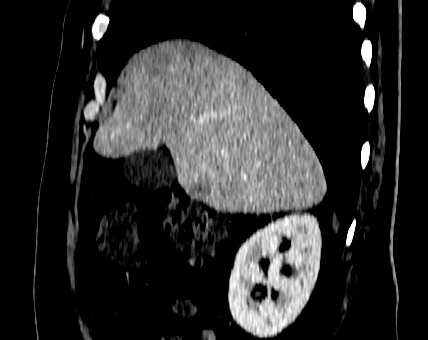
CT abdomen with intravenous contrast, portal venous phase, sagittal reconstruction, narrow liver window (level 70, width 150 HU).
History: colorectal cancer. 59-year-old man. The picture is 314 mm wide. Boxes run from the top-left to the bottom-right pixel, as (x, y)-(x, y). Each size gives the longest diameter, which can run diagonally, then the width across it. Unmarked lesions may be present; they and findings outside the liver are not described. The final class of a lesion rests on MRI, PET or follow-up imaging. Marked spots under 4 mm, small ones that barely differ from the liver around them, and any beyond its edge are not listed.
Findings: Oval hypoattenuating focal lesion in the right hepatic lobe, about 1.4 x 0.9 cm. This is a plane through the right margin of the lesion. It has about 30 HU lower attenuation than the background liver (55 versus 85 HU). Its bounding box is (192, 182)-(209, 192).
Summary: Oval hypoattenuating focal lesion in the right hepatic lobe, 1.4 cm on this plane.
Outcome: It proved malignant.